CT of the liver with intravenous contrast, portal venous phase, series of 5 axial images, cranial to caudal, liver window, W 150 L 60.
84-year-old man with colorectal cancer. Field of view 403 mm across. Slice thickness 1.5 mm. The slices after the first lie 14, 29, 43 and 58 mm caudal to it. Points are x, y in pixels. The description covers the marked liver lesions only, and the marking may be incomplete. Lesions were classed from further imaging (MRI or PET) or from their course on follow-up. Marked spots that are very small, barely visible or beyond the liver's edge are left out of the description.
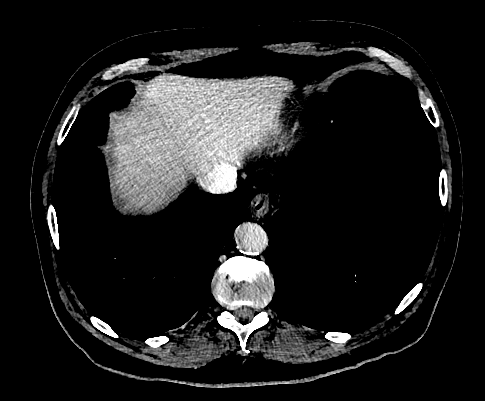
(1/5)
No liver lesion is outlined on this slice. The liver measures about 90 HU.
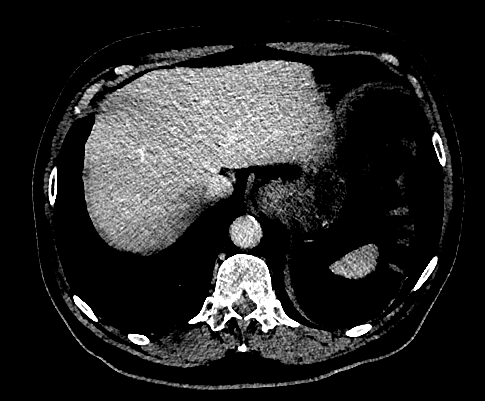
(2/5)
No focal liver lesion is marked on this slice. The liver measures about 80 HU.
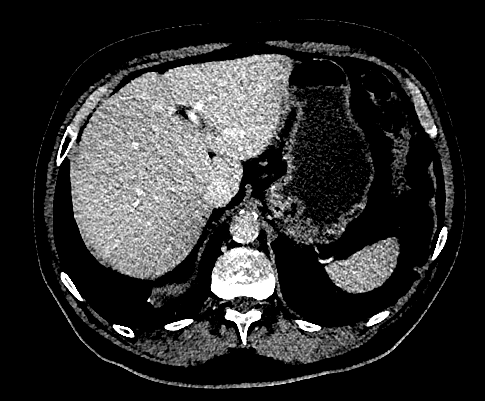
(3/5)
No liver lesion is outlined on this slice. Liver attenuation is about 85 HU.
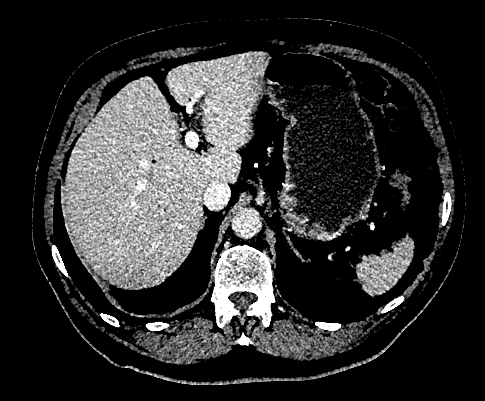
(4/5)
No focal liver lesion is marked on this slice. The liver measures about 85 HU.
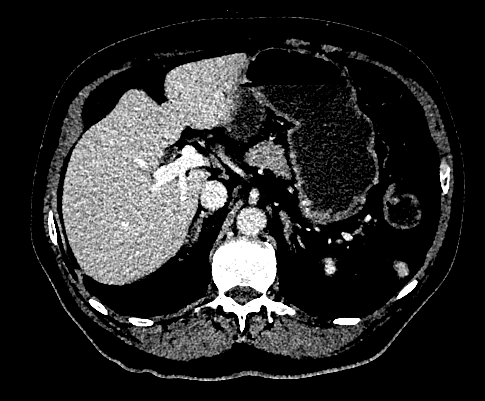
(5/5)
No liver lesion was outlined on this slice. The liver measures about 85 HU.
Impression: No focal liver lesion is marked in this scan.